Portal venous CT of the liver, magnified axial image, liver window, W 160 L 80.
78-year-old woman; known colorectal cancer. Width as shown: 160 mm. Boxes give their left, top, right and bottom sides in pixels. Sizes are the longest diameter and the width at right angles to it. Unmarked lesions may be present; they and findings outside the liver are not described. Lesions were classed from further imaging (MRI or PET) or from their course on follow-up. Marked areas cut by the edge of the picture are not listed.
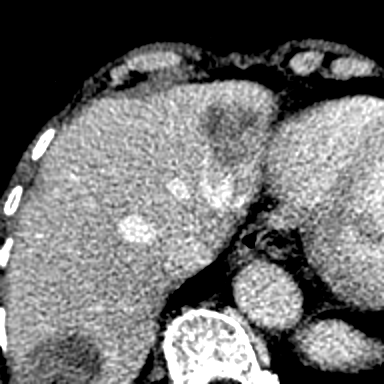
Liver: A heterogeneous focal lesion is seen in the left liver lobe; it measures about 29 x 27 mm on this slice. Its attenuation varies from about 60 to 85 HU, relative to about 110 HU in the background liver. Position: left=200, top=96, right=263, bottom=165.
Conclusion: Heterogeneous focal lesion in the left liver lobe, 29 mm on this slice.
Result of further work-up: Malignant lesion.